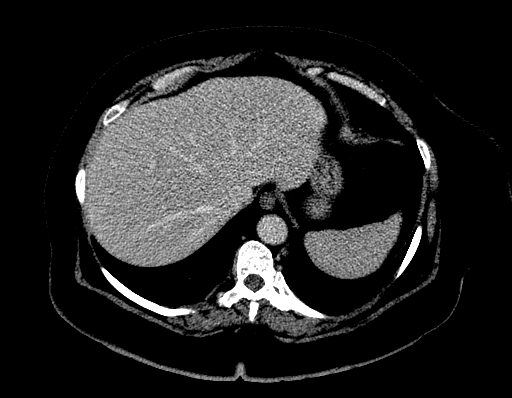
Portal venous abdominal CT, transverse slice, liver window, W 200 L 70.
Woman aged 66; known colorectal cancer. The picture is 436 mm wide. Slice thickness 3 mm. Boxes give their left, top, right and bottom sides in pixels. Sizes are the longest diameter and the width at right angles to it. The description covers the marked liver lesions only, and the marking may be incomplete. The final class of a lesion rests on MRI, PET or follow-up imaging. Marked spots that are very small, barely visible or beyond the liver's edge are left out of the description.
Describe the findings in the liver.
No liver lesion is outlined on this slice.